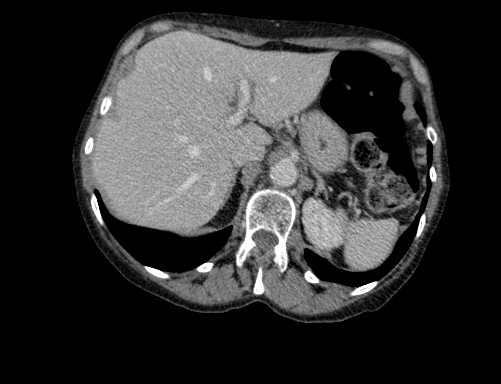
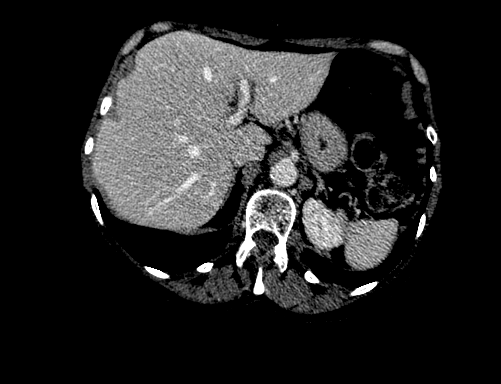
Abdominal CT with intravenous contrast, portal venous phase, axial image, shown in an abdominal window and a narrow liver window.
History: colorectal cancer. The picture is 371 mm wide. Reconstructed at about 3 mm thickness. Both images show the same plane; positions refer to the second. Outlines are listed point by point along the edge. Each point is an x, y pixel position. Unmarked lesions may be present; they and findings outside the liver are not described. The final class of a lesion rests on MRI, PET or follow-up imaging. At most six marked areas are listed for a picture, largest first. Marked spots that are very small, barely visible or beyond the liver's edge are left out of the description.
No focal lesion was marked in the liver shown. The liver measures about 105 HU.